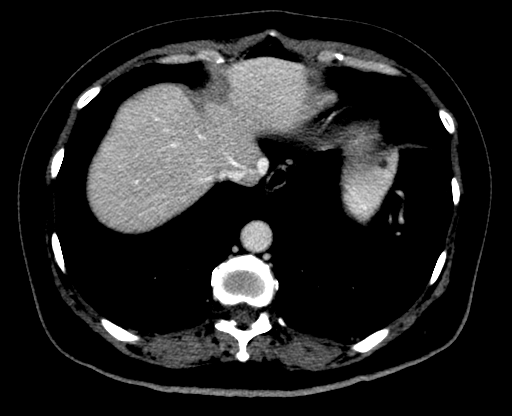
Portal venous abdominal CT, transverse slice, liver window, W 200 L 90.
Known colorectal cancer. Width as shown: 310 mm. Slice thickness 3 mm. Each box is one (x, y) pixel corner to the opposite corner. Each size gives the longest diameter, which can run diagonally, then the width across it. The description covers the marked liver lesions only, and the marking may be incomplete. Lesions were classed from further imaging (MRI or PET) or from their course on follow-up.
Findings: There is a hypoattenuating focal lesion in the left lobe, near the hepatic dome, measuring about 7 by 5 mm. It is too small to characterize on this CT alone. Position: (378, 159) to (386, 169).
Summary: Hypoattenuating focal lesion in the left lobe, 7 mm on this slice.
Outcome: MRI, PET or follow-up imaging showed it to be benign.